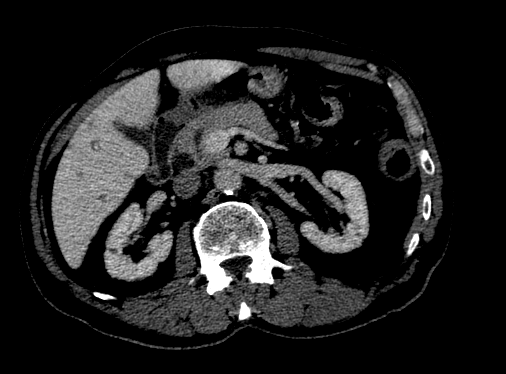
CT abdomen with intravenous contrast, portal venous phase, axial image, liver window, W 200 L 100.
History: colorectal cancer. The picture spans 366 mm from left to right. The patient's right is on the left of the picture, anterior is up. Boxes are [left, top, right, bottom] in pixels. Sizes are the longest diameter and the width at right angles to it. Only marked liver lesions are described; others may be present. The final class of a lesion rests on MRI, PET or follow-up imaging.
- Findings: Mildly hypoattenuating focal lesion in the right liver lobe, in its inferior part, anteriorly, about 0.6 x 0.4 cm.
- Appearance: It is too small to characterize on this CT alone.
- Position: [89, 122, 93, 129].
- Impression: Mildly hypoattenuating focal lesion in the right liver lobe, up to 0.6 cm here.
- Outcome: On further imaging or long-term follow-up, it proved benign.